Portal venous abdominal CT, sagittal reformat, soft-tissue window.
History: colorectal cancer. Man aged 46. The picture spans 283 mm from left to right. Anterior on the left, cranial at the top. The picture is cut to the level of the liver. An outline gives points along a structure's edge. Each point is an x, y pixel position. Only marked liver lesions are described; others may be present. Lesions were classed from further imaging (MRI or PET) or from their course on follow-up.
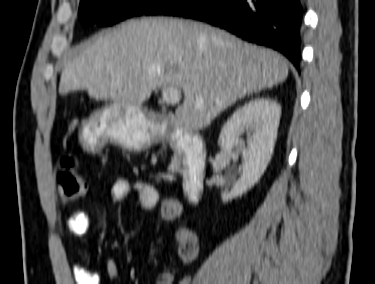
There is a hypoattenuating lesion in the liver, measuring about 1.3 x 0.8 cm. It has about 30 HU lower attenuation than the background liver (60 versus 90 HU). Its edge follows (165, 61) (170, 61) (171, 64) (176, 64) (178, 73) (169, 73) (168, 71) (165, 71). On further imaging or long-term follow-up, it proved benign.